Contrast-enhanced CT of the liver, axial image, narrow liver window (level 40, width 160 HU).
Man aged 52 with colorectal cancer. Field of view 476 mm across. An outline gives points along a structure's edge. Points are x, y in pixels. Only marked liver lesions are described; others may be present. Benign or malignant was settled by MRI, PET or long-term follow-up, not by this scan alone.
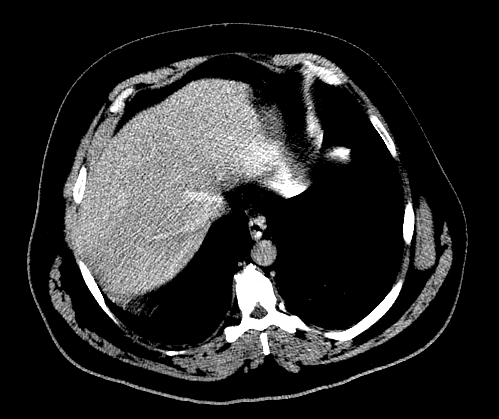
Liver: Hypoattenuating lesion in the liver, about 10 by 6 mm. Its edge follows (193, 185) (196, 185) (201, 189) (197, 192) (192, 189).
Impression: Hypoattenuating lesion in the liver, up to 10 mm here.
Outcome: It proved benign.